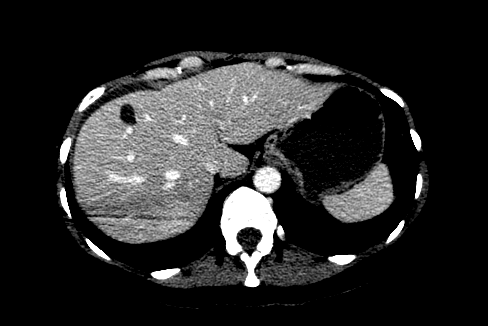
CT abdomen, portal venous phase, axial, coronal and sagittal views through a lesion, liver window, W 150 L 90.
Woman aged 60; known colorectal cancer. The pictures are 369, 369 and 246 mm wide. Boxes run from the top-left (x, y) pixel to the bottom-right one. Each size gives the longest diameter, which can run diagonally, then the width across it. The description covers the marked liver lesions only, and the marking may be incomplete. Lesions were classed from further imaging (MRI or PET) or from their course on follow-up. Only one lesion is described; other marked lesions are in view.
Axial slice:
There is an ovoid markedly hypoattenuating lesion in the right hepatic lobe, anteriorly, measuring about 18 by 13 mm. It measures about 15 HU relative to about 110 HU in the background liver. It is well defined. Position: (120, 104) to (136, 125).
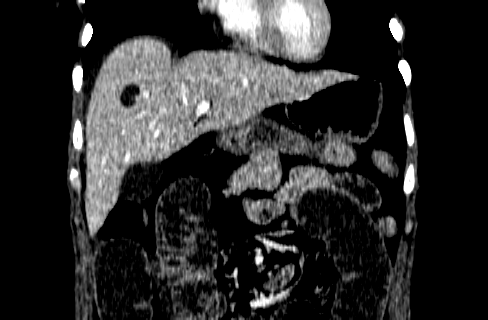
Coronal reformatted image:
20 by 14 mm. It lies within (120, 82) to (140, 105).
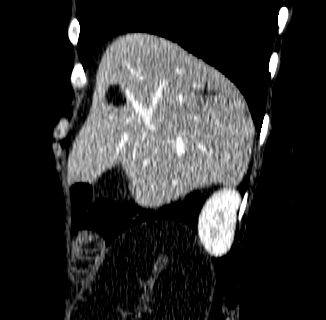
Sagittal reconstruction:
20 by 16 mm. It lies within (105, 82) to (126, 105).
Summary: Over all its slices, the lesion spans 16 mm transverse, 17 mm anteroposterior and 18 mm craniocaudal, volume about 2.2 mL.
Result of further work-up: Benign lesion.